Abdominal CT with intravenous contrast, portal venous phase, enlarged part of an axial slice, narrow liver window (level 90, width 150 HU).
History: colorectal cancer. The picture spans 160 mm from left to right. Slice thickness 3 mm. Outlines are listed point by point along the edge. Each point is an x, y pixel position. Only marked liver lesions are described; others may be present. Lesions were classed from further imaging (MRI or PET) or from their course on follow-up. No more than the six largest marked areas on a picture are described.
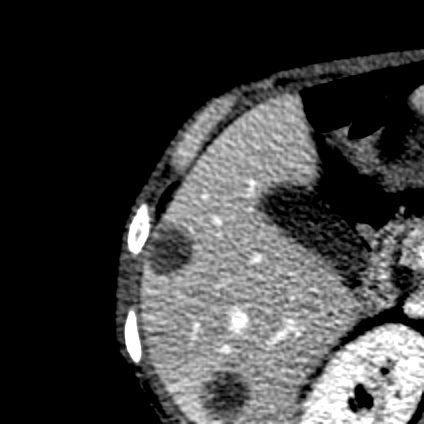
{"findings": "This slice shows two marked liver lesions. (1) Rounded hypoattenuating lesion, 2.0 x 1.7 cm, in the right lobe, outline (168, 224) (185, 230) (195, 246) (193, 261) (187, 269) (171, 277) (158, 275) (148, 259) (158, 230). (2) 1.9 x 1.7 cm hypoattenuating lesion in the right hepatic lobe, posteriorly, outline (216, 372) (235, 372) (249, 388) (247, 403) (233, 419) (216, 419) (204, 405) (206, 384).", "appearance": "Lesion 1 measures about 50 HU relative to about 105 HU in the background liver.", "impression": "Two liver lesions in the right lobe, the larger 2.0 cm on this slice.", "outcome": "Both proved malignant."}